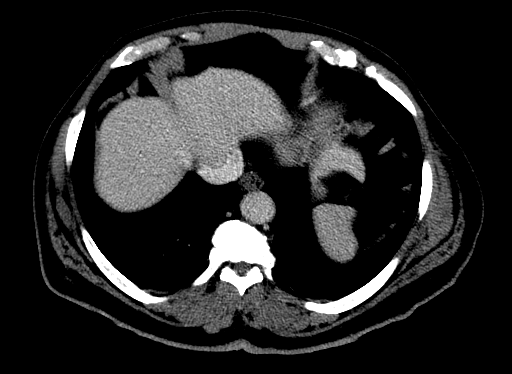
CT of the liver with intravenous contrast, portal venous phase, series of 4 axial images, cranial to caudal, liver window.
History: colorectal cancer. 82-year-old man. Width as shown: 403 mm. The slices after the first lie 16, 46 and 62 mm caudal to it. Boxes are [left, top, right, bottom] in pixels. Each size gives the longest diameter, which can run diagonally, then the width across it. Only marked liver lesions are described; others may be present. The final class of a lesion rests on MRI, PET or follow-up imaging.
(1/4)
No liver lesion was outlined on this slice.
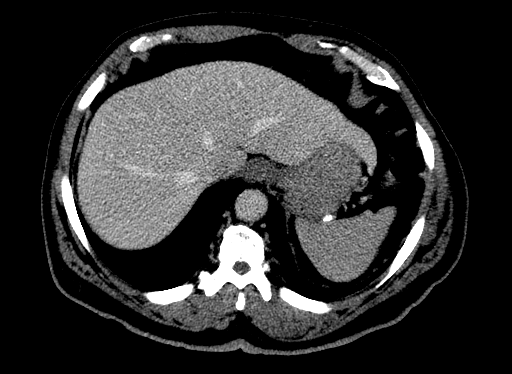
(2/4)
No liver lesion is outlined on this slice.
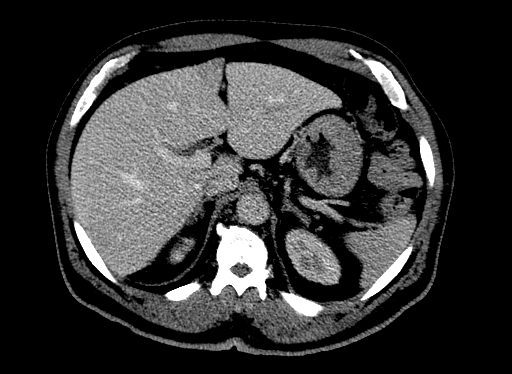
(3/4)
Round mildly hypoattenuating focal lesion in the left lobe, about 2.1 x 1.9 cm. It has about 10 HU lower attenuation than the background liver (85 versus 95 HU). Its bounding box is [198, 61, 222, 86].
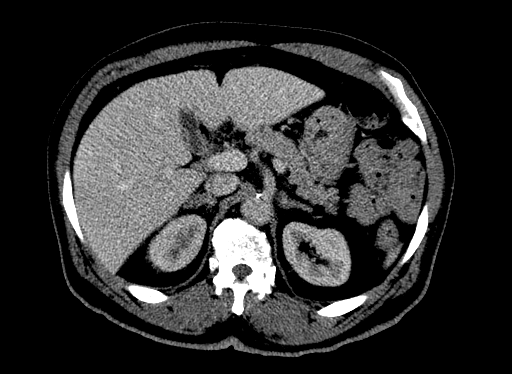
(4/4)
No liver lesion is outlined on this slice.
Conclusion: The scan shows one marked liver lesion in the left lobe. Over all slices, it is 2.0 x 2.4 x 1.0 cm in extent (transverse x anteroposterior x craniocaudal), about 2 mL.
Outcome: It proved benign.